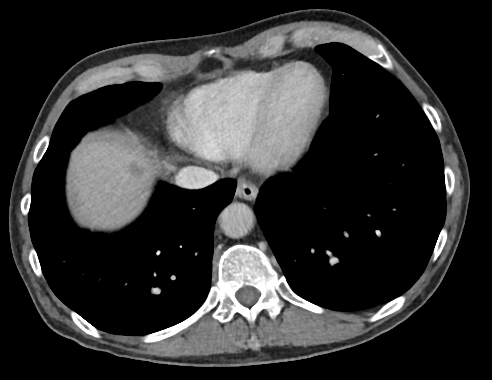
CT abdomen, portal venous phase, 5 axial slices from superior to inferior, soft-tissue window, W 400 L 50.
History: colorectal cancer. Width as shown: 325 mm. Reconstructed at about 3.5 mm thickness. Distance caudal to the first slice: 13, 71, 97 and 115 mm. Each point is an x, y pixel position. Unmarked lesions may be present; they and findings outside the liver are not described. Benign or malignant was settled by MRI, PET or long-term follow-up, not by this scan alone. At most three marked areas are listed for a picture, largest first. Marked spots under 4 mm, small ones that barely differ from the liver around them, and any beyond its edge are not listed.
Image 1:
Hypoattenuating lesion in the right liver lobe, about 1.3 x 1.0 cm. This is a slice through the superior margin of the lesion. It measures about 60 HU relative to about 90 HU in the background liver. Position: (136, 169).
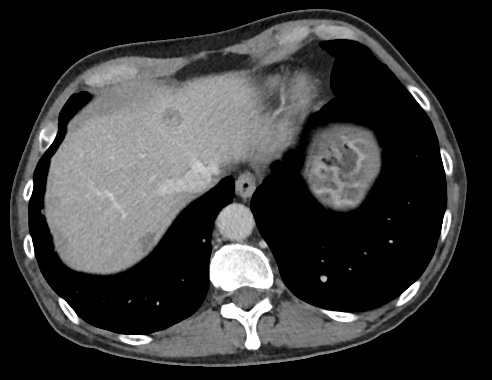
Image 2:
This slice shows three marked liver lesions. (1) 1.9 x 1.6 cm rounded hypoattenuating lesion in the liver, at (169, 116). (2) Hypoattenuating lesion, 1.6 x 1.2 cm, in the right lobe, subcapsular, at (147, 240). (3) Oval mildly hypoattenuating focal lesion, 1.1 x 0.8 cm, in the right hepatic lobe, at (55, 201). Lesion 1 has about 20 HU lower attenuation than the background liver (85 versus 105 HU).
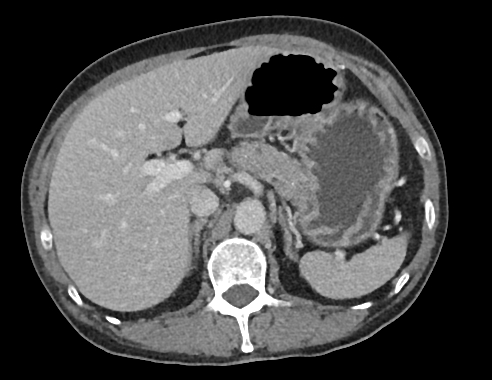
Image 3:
No focal lesion was marked in the liver shown.
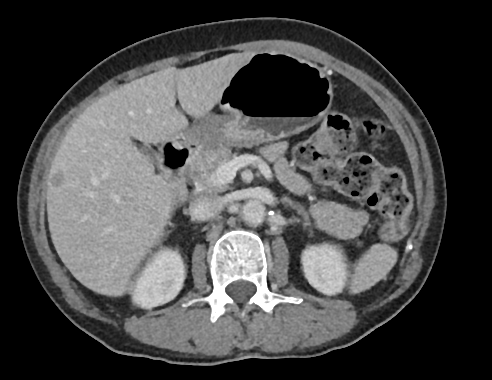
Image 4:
Ovoid hypoattenuating focal lesion in the right liver lobe, about 1.4 x 0.9 cm. It measures about 75 HU relative to about 105 HU in the background liver. It lies at (59, 176).
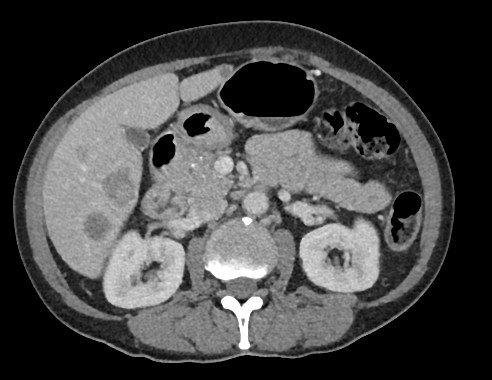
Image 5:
This slice shows four marked liver lesions. (1) 2.8 x 2.5 cm round heterogeneous focal lesion in the right liver lobe, at (118, 185). (2) 2.2 x 2.1 cm rounded hypoattenuating lesion in the right lobe, at (97, 226). (3) Round hypoattenuating lesion, 1.2 x 1.1 cm, in the right hepatic lobe, at (83, 153). Lesion 1's attenuation varies from about 60 to 80 HU, relative to about 105 HU in the background liver.
Conclusion: Disseminated liver lesions, more than 15 in both lobes. Across all its slices, the largest extends 2.6 cm transverse, 3.1 cm anteroposterior and 2.4 cm craniocaudal, with a volume of about 7.4 mL.
Outcome: MRI, PET or follow-up imaging showed all of them to be malignant.